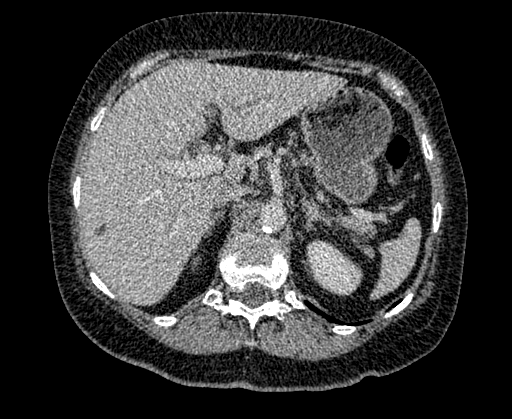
CT abdomen, portal venous phase, axial slice through the mid liver, abdominal window (level 50, width 350 HU).
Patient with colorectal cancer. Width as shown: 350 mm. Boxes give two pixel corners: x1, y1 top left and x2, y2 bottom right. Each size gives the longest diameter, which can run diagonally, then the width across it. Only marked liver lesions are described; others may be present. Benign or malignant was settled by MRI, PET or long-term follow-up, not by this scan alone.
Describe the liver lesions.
A hypoattenuating lesion is seen in the right lobe; it measures about 1.1 x 1.0 cm on this slice.
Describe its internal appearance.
It measures about 20 HU relative to about 95 HU in the background liver. It is well circumscribed.
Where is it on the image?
It lies within x1=93 y1=222 x2=107 y2=237.
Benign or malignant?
Benign lesion.